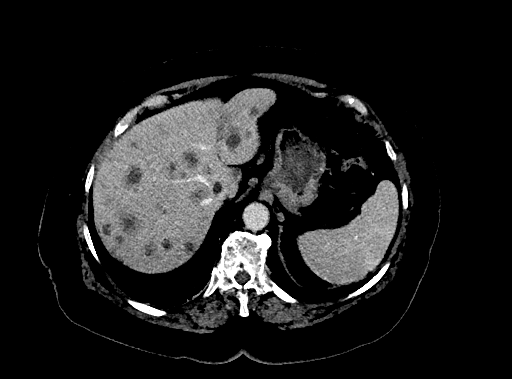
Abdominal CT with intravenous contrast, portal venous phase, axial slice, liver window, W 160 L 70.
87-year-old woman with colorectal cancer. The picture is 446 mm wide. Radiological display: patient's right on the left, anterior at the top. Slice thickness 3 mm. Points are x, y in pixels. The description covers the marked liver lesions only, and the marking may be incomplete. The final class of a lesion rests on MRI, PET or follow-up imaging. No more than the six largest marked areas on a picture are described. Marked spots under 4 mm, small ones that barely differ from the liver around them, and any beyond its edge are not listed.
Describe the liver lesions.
Numerous liver lesions are marked on this slice. (1) 2.8 x 1.7 cm heterogeneous lesion in the left lobe, at (231, 138). (2) Rounded hypoattenuating lesion, 1.5 x 1.3 cm, about 40 HU, in the right hepatic lobe, with the slice passing through its inferior margin, at (129, 223). (3) 1.6 x 1.2 cm ovoid hypoattenuating lesion in the right lobe, about 35 HU, at (134, 177). (4) 1.6 x 1.2 cm ovoid hypoattenuating lesion in the liver, about 40 HU, at (191, 159). (5) 1.2 x 0.9 cm ovoid hypoattenuating lesion in the liver, about 55 HU, at (200, 194). (6) 1.2 x 0.9 cm hypoattenuating focal lesion in the right liver lobe, subcapsular, about 30 HU, at (191, 248).
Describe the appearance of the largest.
Lesion 1's attenuation varies from about 30 to 65 HU, relative to about 80 HU in the background liver.
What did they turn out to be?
Those listed proved malignant.